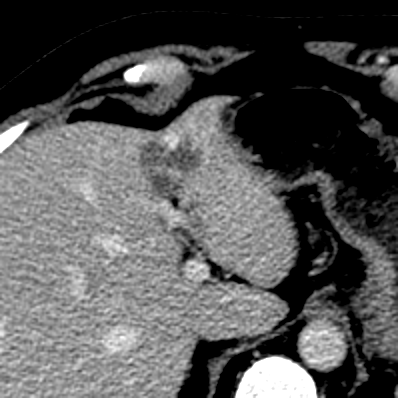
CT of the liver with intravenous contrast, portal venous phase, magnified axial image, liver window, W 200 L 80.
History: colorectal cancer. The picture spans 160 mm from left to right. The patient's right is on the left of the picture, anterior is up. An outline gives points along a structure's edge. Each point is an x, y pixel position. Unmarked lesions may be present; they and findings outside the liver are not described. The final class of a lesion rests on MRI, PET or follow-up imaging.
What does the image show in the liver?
There is a heterogeneous focal lesion in the liver, measuring about 2.7 x 2.6 cm.
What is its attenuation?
It measures mostly 50 to 85 HU, relative to about 95 HU in the background liver.
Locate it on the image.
Outline: (170, 132) (187, 134) (191, 145) (194, 148) (201, 148) (203, 152) (197, 171) (183, 180) (185, 191) (181, 195) (172, 195) (152, 185) (142, 175) (140, 167) (142, 144) (150, 140) (159, 140).
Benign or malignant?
On further imaging or long-term follow-up, it proved benign.